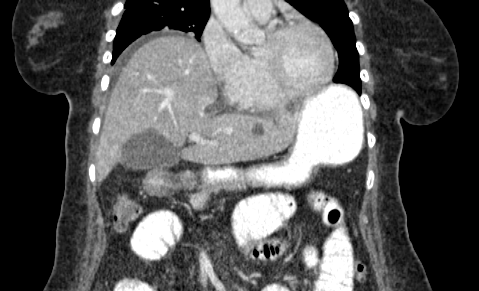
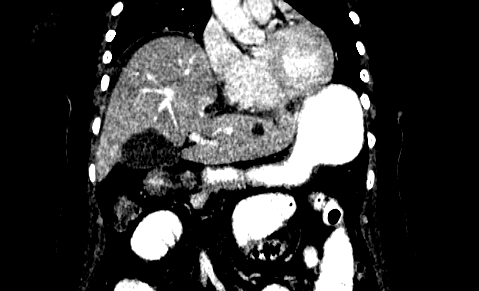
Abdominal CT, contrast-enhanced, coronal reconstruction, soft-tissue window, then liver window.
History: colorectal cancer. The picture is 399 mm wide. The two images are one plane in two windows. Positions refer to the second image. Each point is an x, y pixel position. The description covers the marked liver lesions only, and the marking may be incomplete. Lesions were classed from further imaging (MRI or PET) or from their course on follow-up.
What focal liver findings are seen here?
There is a rounded markedly hypoattenuating focal lesion in the left lobe, measuring about 1.2 x 1.1 cm.
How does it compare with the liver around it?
It measures about 15 HU relative to about 100 HU in the background liver. Its margin is well defined.
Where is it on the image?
Position: (257, 130).
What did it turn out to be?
Benign lesion.